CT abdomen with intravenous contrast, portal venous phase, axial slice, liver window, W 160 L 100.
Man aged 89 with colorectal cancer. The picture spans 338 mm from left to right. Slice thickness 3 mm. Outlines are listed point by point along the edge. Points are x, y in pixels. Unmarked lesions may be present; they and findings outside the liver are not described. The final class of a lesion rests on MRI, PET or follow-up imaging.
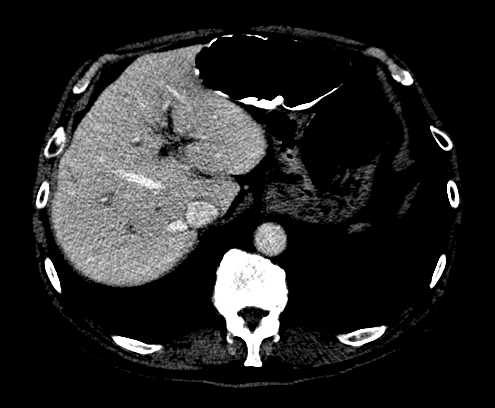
Description: No focal lesion was marked in the liver shown. Liver attenuation is about 110 HU.